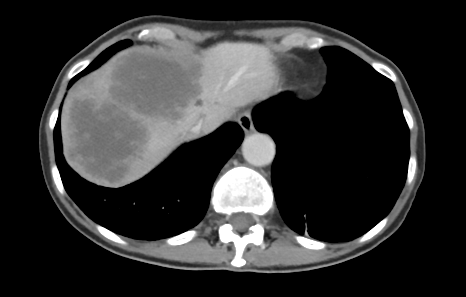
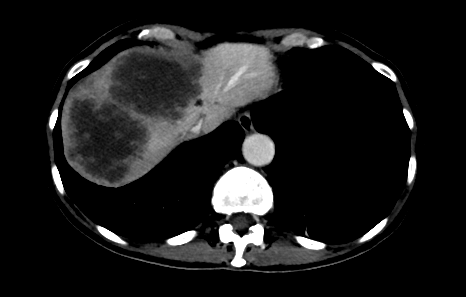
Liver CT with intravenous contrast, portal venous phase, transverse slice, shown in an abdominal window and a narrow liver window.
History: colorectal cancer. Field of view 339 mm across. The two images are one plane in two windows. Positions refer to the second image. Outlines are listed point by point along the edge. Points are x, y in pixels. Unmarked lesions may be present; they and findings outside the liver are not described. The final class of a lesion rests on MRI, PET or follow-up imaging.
{"findings": "Two focal liver lesions are marked on this slice. (1) 119 by 68 mm hypoattenuating lesion mostly in the right hepatic lobe, outline 177,46 198,54 202,64 199,98 176,124 129,110 147,130 135,162 114,182 88,172 71,154 75,145 70,119 73,103 89,101 99,107 115,104 111,95 113,73 126,55. (2) Hypoattenuating lesion, 6 mm, in the liver, outline 198,99 201,100 202,103 201,105 196,106 194,104. Lesion 2 is too small to characterize on this CT alone.", "appearance": "Lesion 1 measures about 30 HU relative to about 90 HU in the adjacent liver.", "impression": "Two liver lesions, the larger 119 mm on this slice.", "outcome": "Lesion 1 was malignant; lesion 2 was benign."}